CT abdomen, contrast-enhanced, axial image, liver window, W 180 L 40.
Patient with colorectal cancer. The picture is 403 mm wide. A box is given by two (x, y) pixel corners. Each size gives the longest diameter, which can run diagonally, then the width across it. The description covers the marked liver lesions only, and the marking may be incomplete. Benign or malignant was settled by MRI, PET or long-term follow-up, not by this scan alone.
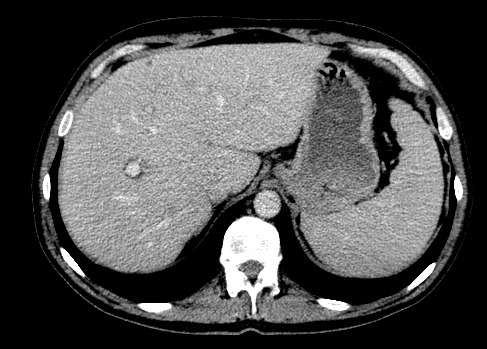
This slice shows a hypoattenuating lesion of about 6 x 4 mm in the liver. It is too small to characterize on this CT alone. It lies within (146, 60)-(152, 65). It was classed as benign on MRI, PET or follow-up.